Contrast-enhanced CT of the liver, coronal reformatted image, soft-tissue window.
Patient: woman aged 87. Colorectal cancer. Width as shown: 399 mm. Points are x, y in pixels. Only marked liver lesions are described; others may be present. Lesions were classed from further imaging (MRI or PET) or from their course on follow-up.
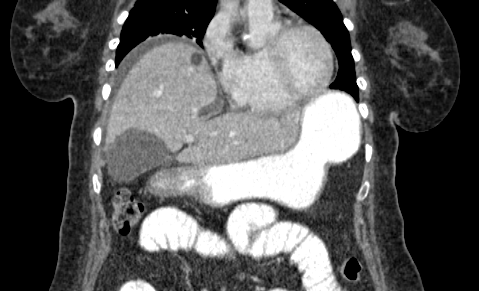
Liver: This plane shows a markedly hypoattenuating lesion of about 1.2 x 1.1 cm in the liver, near the hepatic dome. Its attenuation is about -10 HU; the background liver is about 90 HU. It is well circumscribed. Location on the image: (196, 59).
Summary: Markedly hypoattenuating lesion in the liver, 1.2 cm on this plane.
Outcome: Benign.